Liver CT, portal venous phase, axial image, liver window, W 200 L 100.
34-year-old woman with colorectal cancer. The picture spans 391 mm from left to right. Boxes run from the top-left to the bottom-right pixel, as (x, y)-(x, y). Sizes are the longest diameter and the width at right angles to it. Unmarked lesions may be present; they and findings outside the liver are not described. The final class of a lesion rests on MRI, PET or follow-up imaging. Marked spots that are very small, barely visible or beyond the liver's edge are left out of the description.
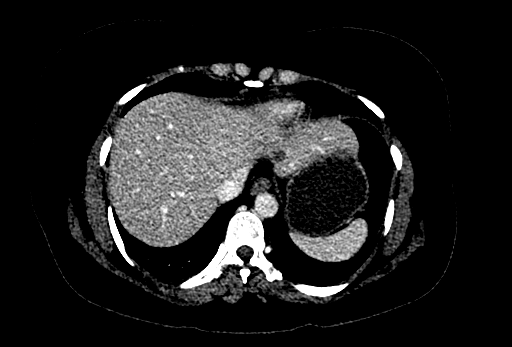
Description: A hypoattenuating lesion is seen in the liver; it measures about 9 mm on this slice. It is under 1 cm, too small to characterize on CT. It lies within (275, 151)-(284, 162).
Impression: Hypoattenuating lesion of 9 mm in the liver.
Outcome: MRI, PET or follow-up imaging showed it to be benign.